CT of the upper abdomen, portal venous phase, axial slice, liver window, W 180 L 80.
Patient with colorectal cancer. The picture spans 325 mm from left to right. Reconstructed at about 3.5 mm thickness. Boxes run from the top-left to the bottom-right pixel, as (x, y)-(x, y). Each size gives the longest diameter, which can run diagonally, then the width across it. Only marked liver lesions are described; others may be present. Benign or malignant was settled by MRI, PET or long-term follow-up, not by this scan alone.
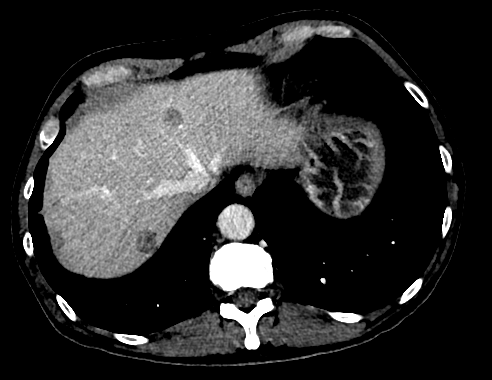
Description: Three marked liver lesions are seen on this slice. (1) 19 by 16 mm hypoattenuating focal lesion in the right liver lobe, subcapsular, within (135, 227)-(157, 254). (2) Oval hypoattenuating lesion, 18 by 14 mm, about 80 HU, in the liver, within (159, 106)-(185, 127). (3) Oval mildly hypoattenuating lesion, 12 by 8 mm, about 85 HU, in the right lobe, within (50, 193)-(62, 210). Lesion 1's attenuation is about 55 HU; the adjacent liver is about 90 HU.
Impression: Three liver lesions, the largest 19 mm on this slice. All are hypoattenuating to the liver.
Outcome: All of them proved malignant.